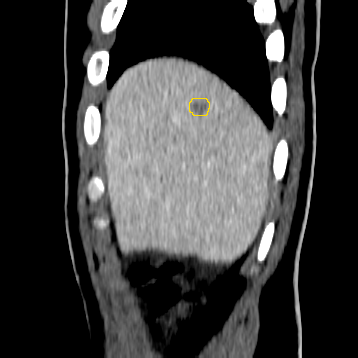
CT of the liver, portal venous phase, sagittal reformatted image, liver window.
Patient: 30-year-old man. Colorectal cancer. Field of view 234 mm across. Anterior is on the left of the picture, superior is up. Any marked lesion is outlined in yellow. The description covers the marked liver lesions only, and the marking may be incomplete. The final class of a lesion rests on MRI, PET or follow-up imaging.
Findings: This plane shows a hypoattenuating focal lesion of about 10 by 8 mm in the right liver lobe.
Impression: Hypoattenuating focal lesion in the right liver lobe, up to 10 mm here.
Outcome: It was classed as benign on MRI, PET or follow-up.